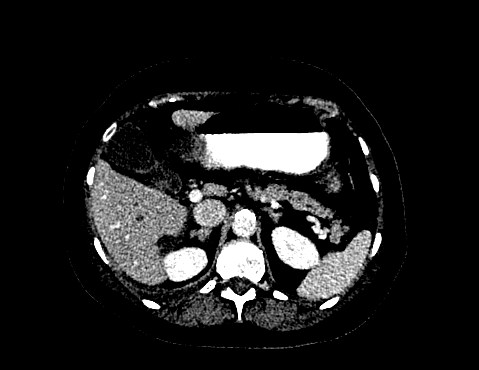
Abdominal CT with intravenous contrast, three planes through one lesion, narrow liver window (level 90, width 150 HU).
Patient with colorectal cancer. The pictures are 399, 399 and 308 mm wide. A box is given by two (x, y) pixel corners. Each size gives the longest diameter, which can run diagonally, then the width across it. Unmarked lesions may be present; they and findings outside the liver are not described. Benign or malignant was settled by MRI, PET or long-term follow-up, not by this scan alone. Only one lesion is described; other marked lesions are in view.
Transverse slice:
Hypoattenuating lesion in the right lobe, in its inferior part, posteriorly, about 2.0 x 1.7 cm. Its attenuation is about 15 HU; the background liver is about 95 HU. Its margin is well defined. Location on the image: (157, 234)-(177, 256).
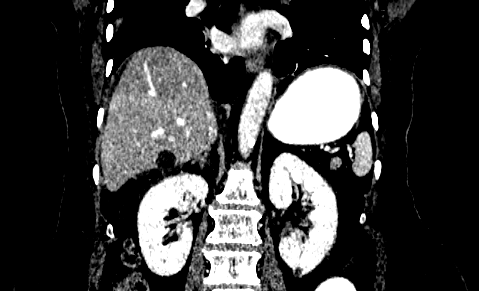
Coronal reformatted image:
2.0 x 1.5 cm. Its bounding box is (153, 150)-(177, 166).
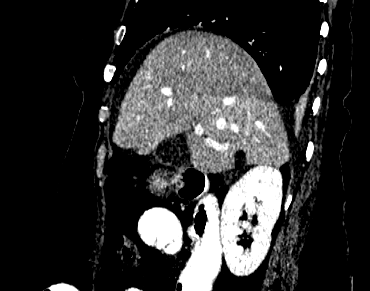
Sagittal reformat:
1.5 x 1.5 cm. Location on the image: (232, 150)-(249, 166).
Summary: Across all its slices, the lesion extends 2.2 cm transverse, 2.2 cm anteroposterior and 1.4 cm craniocaudal, with a volume of about 2.7 mL.
Result of further work-up: It proved benign.